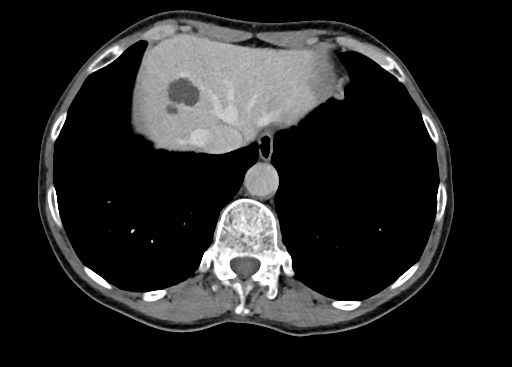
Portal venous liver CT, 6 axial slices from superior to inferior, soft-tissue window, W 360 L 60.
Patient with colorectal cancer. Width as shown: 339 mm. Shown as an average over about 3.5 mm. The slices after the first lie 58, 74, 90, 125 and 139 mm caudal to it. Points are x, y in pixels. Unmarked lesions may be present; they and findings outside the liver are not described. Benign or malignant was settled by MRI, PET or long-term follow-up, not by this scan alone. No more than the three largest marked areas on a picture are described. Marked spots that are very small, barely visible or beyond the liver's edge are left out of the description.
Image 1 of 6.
This slice shows a markedly hypoattenuating focal lesion of about 26 by 22 mm in the liver. It has about 105 HU lower attenuation than the background liver (10 versus 115 HU). Its margin is well defined.
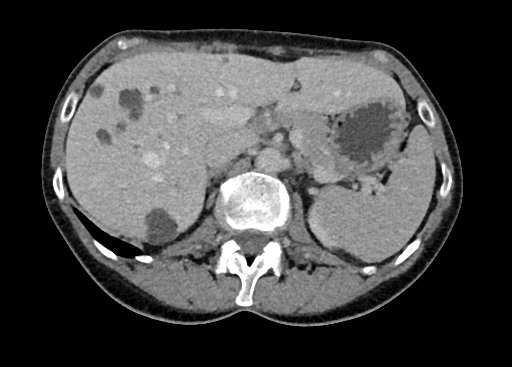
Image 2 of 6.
This slice shows seven marked areas in the liver. Areas 2 and 3 join outside this slice. (1) Round markedly hypoattenuating lesion, 21 by 21 mm, in the right liver lobe, posteriorly, at (159, 223). (2) Ovoid hypoattenuating focal lesion, 24 by 16 mm, in the right hepatic lobe, at (131, 99). (3) 12 by 9 mm hypoattenuating lesion in the right hepatic lobe, at (105, 139). Area 1 has about 100 HU lower attenuation than the background liver (10 versus 110 HU). It is well defined.
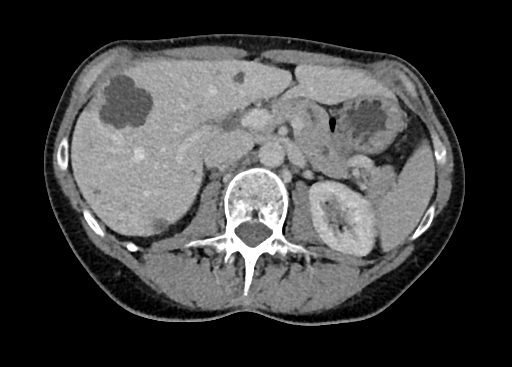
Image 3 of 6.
Three focal liver lesions are marked on this slice. (1) 36 by 36 mm markedly hypoattenuating focal lesion in the right lobe, at (125, 104). (2) 12 by 8 mm hypoattenuating lesion in the right hepatic lobe, posteriorly, subcapsular, with the slice passing through its inferior margin, at (160, 224). (3) 9 by 7 mm hypoattenuating lesion in the left hepatic lobe, at (240, 77). Lesion 1 measures about 10 HU relative to about 110 HU in the background liver. It is well defined.
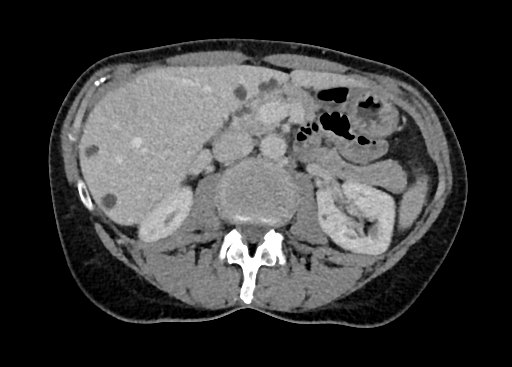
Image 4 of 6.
Four focal liver lesions are marked on this slice. (1) 15 by 9 mm oval markedly hypoattenuating lesion in the liver, at (268, 85). (2) 9 mm hypoattenuating focal lesion in the liver, at (241, 93). (3) Hypoattenuating focal lesion, 9 mm, in the right liver lobe, posteriorly, at (109, 200). Lesion 1 has about 95 HU lower attenuation than the background liver (15 versus 110 HU). It is well defined.
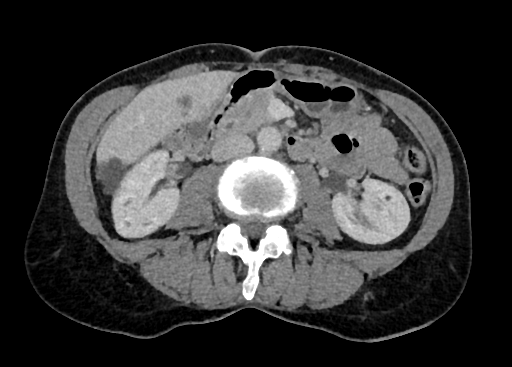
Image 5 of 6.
Two marked liver lesions are seen on this slice. (1) 26 by 17 mm ovoid markedly hypoattenuating lesion in the right liver lobe, in its inferior part, subcapsular, at (110, 171). (2) Hypoattenuating lesion, 8 mm, in the liver, with the slice passing through its superior margin, at (185, 100). Lesion 1 has about 105 HU lower attenuation than the background liver (10 versus 115 HU). It is well circumscribed.
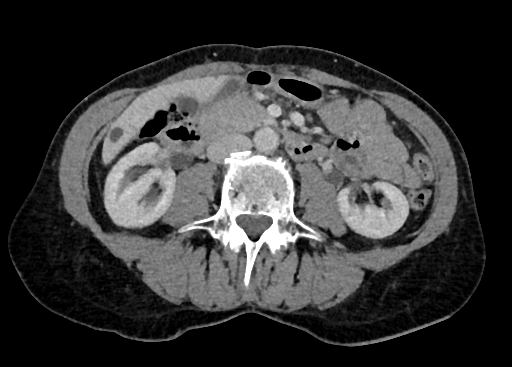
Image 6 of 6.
Two marked liver lesions are seen on this slice. (1) Markedly hypoattenuating focal lesion, 14 by 11 mm, in the liver, subcapsular, at (187, 103). (2) 10 by 8 mm round markedly hypoattenuating focal lesion in the right hepatic lobe, in its inferior part, at (116, 134). Lesion 1's attenuation is about 10 HU; the adjacent liver is about 110 HU.
Summary: More than 15 liver lesions are marked in the scan in both lobes. The largest has a longest axial diameter of 45 mm over all slices and a craniocaudal extent of 36 mm; its volume is about 19 mL.
Outcome: All of them were benign.